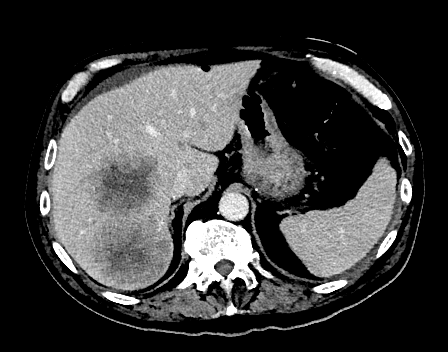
Portal venous abdominal CT, axial, coronal and sagittal views through a lesion, narrow liver window (level 50, width 150 HU).
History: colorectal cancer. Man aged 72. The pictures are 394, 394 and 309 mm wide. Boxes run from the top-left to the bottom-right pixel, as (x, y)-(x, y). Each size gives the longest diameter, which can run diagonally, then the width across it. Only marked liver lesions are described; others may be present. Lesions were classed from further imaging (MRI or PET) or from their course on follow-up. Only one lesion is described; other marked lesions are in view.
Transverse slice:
This slice shows an ovoid mildly hypoattenuating lesion of about 12 x 8 mm in the left lobe. Its attenuation is about 60 HU; the background liver is about 75 HU. Its bounding box is (198, 120)-(209, 130).
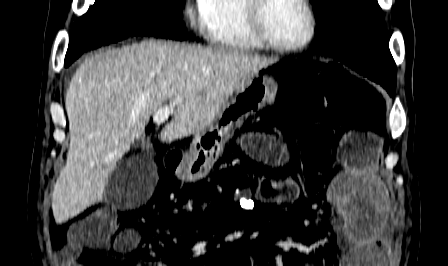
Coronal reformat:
9 mm. Position: (198, 89)-(206, 97).
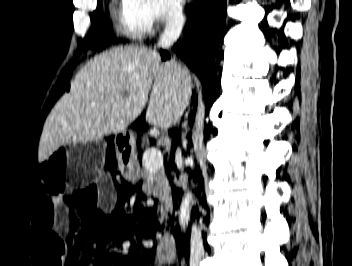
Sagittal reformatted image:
9 mm. Location on the image: (120, 89)-(129, 97).
IMPRESSION: Over all its slices, the lesion spans 12 mm transverse, 10 mm anteroposterior and 8 mm craniocaudal, volume about 0.44 mL.
Final classification: Malignant.